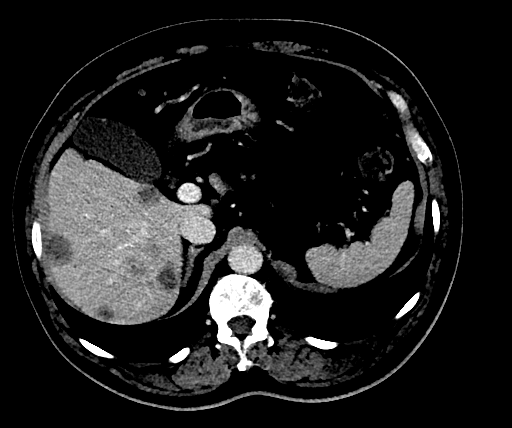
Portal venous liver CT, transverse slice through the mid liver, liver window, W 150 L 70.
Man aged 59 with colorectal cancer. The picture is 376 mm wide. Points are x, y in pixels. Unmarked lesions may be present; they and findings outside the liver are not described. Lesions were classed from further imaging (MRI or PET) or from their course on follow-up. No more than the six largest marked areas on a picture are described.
This slice shows six marked liver lesions. (1) Hypoattenuating lesion, 26 x 20 mm, in the right lobe, at (60, 253). (2) 20 x 14 mm oval hypoattenuating lesion in the right hepatic lobe, posteriorly, at (166, 277). (3) Oval hypoattenuating focal lesion, 18 x 13 mm, in the right lobe, subcapsular, at (148, 193). (4) 18 x 12 mm mildly hypoattenuating lesion in the right liver lobe, posteriorly, at (137, 267). (5) Hypoattenuating lesion, 13 x 10 mm, in the right liver lobe, posteriorly, subcapsular, at (105, 312). (6) 13 x 10 mm ovoid mildly hypoattenuating lesion in the right lobe, with the slice passing through its superior margin, at (152, 248). Lesion 1 has about 35 HU lower attenuation than the background liver (50 versus 85 HU). All of them proved to be malignant.